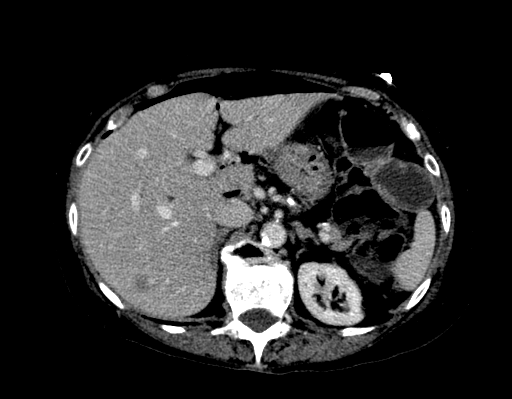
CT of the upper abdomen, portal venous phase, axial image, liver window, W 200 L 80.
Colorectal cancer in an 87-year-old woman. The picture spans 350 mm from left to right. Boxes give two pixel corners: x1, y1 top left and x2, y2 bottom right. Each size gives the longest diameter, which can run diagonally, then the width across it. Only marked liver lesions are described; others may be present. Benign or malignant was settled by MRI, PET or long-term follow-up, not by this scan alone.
Description: Three focal liver lesions are marked on this slice. (1) Hypoattenuating focal lesion, 1.2 x 1.0 cm, in the right liver lobe, within x1=135 y1=276 x2=148 y2=291. (2) Hypoattenuating lesion, 0.6 cm, in the left lobe, within x1=265 y1=145 x2=271 y2=153. (3) 0.5 cm hypoattenuating focal lesion in the right lobe, within x1=168 y1=195 x2=174 y2=201. Lesions 2 and 3 are too small to characterize. Lesion 1 measures about 65 HU relative to about 95 HU in the background liver.
IMPRESSION: Three liver lesions in both lobes, the largest 1.2 cm on this slice. All are hypoattenuating to the liver.
Final classification: Lesions 1 and 2 were malignant; lesion 3 was benign.